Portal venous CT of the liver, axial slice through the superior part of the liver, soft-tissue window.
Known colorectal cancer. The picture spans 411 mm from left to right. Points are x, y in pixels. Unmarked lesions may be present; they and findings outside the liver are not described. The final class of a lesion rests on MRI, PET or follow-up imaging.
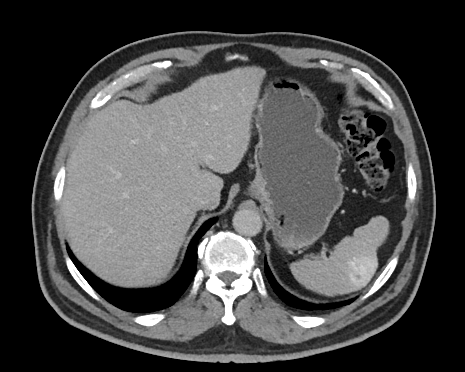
Findings: No focal liver lesion is marked on this slice. Liver attenuation is about 85 HU.